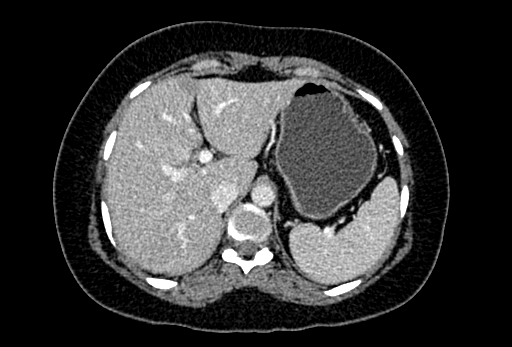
Portal venous abdominal CT, three planes through one lesion, soft-tissue window.
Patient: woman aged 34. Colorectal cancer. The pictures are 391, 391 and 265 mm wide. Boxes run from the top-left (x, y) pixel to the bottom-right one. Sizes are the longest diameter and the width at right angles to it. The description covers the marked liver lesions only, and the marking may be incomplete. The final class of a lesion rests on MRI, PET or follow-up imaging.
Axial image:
This slice shows an oval hypoattenuating focal lesion of about 1.6 x 1.2 cm in the liver. Its attenuation is about 80 HU; the background liver is about 115 HU. Its bounding box is (179, 77) to (197, 94).
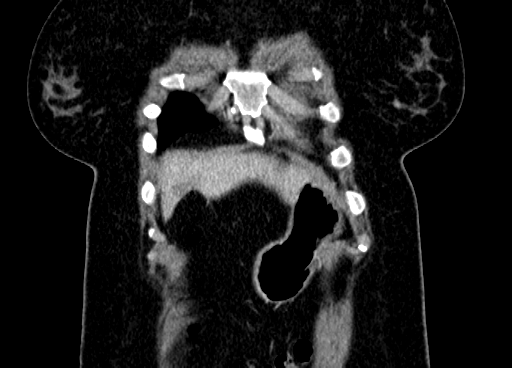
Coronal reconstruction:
1.6 x 0.8 cm. It lies within (174, 181) to (193, 192).
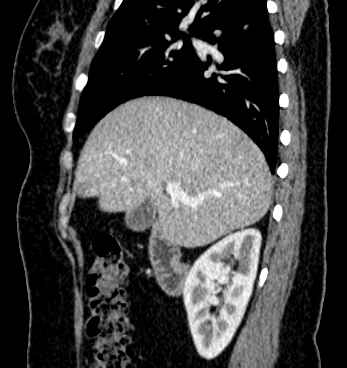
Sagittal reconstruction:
1.0 x 0.8 cm. Its bounding box is (77, 182) to (88, 192).
Impression: Across all its slices, the lesion extends 2.0 cm transverse, 1.5 cm anteroposterior and 1.0 cm craniocaudal, with a volume of about 0.74 mL.
Outcome: It was classed as benign on MRI, PET or follow-up.